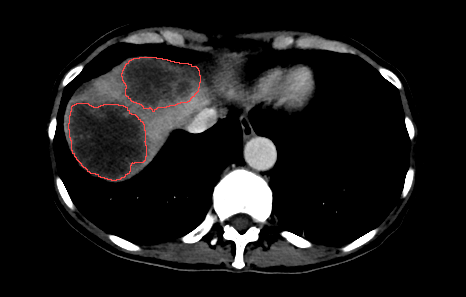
Abdominal CT with intravenous contrast, portal venous phase, axial slice, liver window, W 200 L 100.
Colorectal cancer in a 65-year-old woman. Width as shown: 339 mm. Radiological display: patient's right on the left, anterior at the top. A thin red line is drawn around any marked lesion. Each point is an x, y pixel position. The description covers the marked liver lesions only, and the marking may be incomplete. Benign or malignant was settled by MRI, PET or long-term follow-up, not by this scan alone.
- Findings: One marked liver lesion is cut in two separate parts on this slice. (1) 65 by 53 mm hypoattenuating mass in the right liver lobe, extending to the liver capsule, at (106, 140). (2) 57 by 38 mm ovoid hypoattenuating lesion in the liver, extending to the liver capsule, about 40 HU, at (152, 82).
- Appearance: Part 1 measures about 25 HU relative to about 80 HU in the adjacent liver.
- Outcome: The lesion proved malignant.